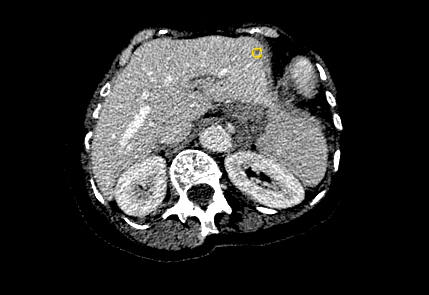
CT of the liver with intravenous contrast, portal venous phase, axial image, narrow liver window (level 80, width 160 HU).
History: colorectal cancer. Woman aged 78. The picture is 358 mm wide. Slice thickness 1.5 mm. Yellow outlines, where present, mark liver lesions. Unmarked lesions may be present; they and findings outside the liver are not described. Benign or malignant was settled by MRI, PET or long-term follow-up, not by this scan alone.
Findings: This slice shows a hypoattenuating lesion of about 0.5 cm in the left lobe. It is too small to characterize.
Summary: Hypoattenuating lesion of 0.5 cm in the left lobe.
Outcome: On further imaging or long-term follow-up, it proved benign.